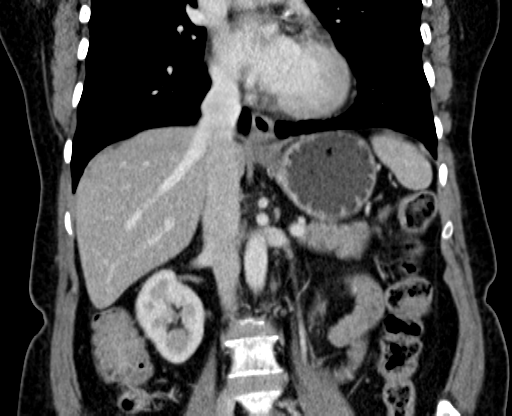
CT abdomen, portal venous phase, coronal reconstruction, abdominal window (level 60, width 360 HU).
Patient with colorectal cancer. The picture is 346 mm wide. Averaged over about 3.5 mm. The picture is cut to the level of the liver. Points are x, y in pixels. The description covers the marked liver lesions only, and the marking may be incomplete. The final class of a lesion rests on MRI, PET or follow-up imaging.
No focal lesion was marked in the liver shown.